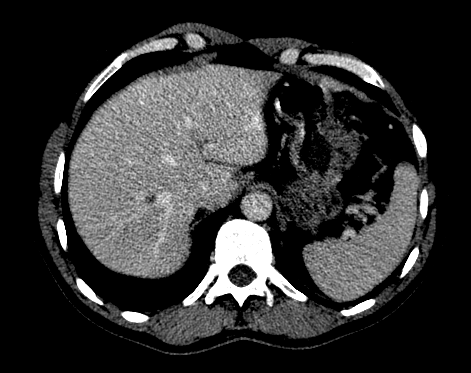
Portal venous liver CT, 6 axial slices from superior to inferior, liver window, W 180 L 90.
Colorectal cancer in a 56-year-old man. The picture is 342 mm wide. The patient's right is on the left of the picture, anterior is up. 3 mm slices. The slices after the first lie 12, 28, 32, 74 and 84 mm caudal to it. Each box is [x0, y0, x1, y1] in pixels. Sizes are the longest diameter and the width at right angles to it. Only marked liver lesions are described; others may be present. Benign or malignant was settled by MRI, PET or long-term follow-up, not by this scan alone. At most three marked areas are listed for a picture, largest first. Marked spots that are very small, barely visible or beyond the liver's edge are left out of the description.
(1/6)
A hypoattenuating lesion is seen in the right liver lobe; it measures about 6 mm on this slice. It is too small to characterize. Its bounding box is [147, 196, 154, 202].
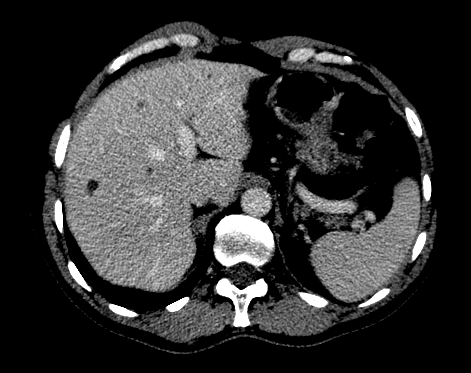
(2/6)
At least three marked liver lesions are seen on this slice. (1) Ovoid hypoattenuating lesion, 13 by 9 mm, in the right hepatic lobe, within [86, 179, 98, 195]. (2) 7 mm hypoattenuating lesion in the liver, within [137, 100, 146, 107]. (3) Hypoattenuating lesion, 4 mm, in the right hepatic lobe, within [148, 167, 152, 171]. Lesions 2 and 3 are too small to characterize on this CT alone. Lesion 1 has about 75 HU lower attenuation than the background liver (20 versus 95 HU). It is well defined.
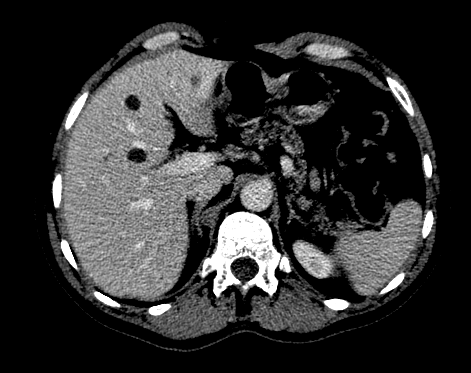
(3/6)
Four focal liver lesions are marked on this slice. (1) 15 by 11 mm ovoid markedly hypoattenuating lesion in the right lobe, within [127, 148, 146, 163]. (2) Round markedly hypoattenuating lesion, 12 by 11 mm, about 10 HU, in the right liver lobe, anteriorly, within [125, 95, 140, 110]. (3) Hypoattenuating focal lesion, 7 mm, in the liver, within [191, 75, 198, 84]. Lesion 3 is too small to characterize on this CT alone. Lesion 1's attenuation is about 5 HU; the background liver is about 95 HU. It is well circumscribed.
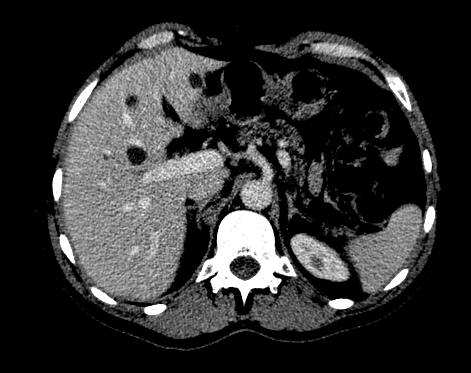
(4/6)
This slice shows four marked liver lesions. (1) Rounded markedly hypoattenuating lesion, 15 by 13 mm, in the right hepatic lobe, within [127, 146, 146, 164]. (2) Hypoattenuating lesion, 8 mm, in the right hepatic lobe, anteriorly, within [127, 96, 137, 106]. (3) Hypoattenuating focal lesion, 8 mm, in the liver, within [191, 76, 199, 85]. Lesion 3 is too small to characterize. Lesion 1 has about 90 HU lower attenuation than the background liver (5 versus 95 HU). It is well defined.
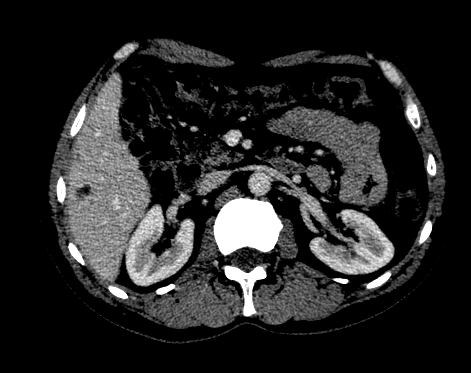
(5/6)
A hypoattenuating lesion is seen in the right lobe, in its inferior part; it measures about 13 by 9 mm on this slice. Its attenuation is about 30 HU; the background liver is about 95 HU. It is well defined. It lies within [76, 185, 90, 200].
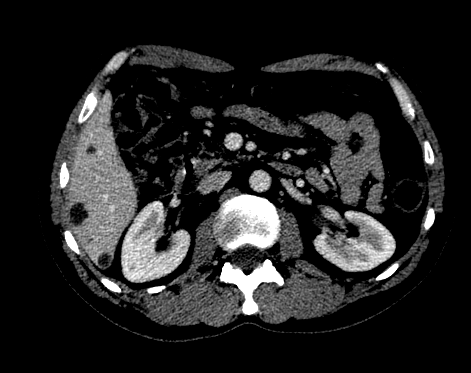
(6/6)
This slice shows four marked liver lesions. (1) 17 by 14 mm markedly hypoattenuating lesion in the right hepatic lobe, inferiorly, within [69, 203, 87, 225]. (2) Rounded markedly hypoattenuating lesion, 11 by 9 mm, about 15 HU, in the right hepatic lobe, inferiorly, posteriorly, subcapsular, within [98, 252, 110, 265]. (3) 8 by 6 mm hypoattenuating lesion in the right liver lobe, inferiorly, within [87, 146, 97, 153]. Lesion 3 is too small to characterize. Lesion 1 has about 85 HU lower attenuation than the background liver (10 versus 95 HU). It is well circumscribed.
Summary: More than 15 liver lesions are marked in the scan. The largest by volume has a longest axial diameter of 15 mm over all slices and a craniocaudal extent of 16 mm; its volume is about 1.8 mL.
Outcome: All of them were benign.